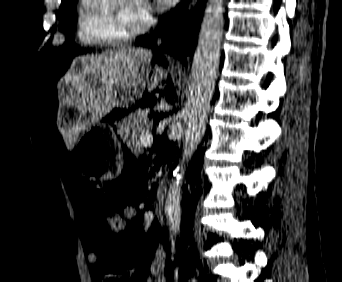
CT of the upper abdomen, portal venous phase, sagittal reconstruction, narrow liver window (level 100, width 160 HU).
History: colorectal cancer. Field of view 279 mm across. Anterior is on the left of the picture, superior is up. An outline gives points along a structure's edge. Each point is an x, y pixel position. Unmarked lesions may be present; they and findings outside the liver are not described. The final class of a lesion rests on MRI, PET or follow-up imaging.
Five marked areas are seen in the liver on this plane. Some of them are parts of one outlined lesion. (1) Irregular hypoattenuating mass, 4.3 x 2.2 cm, mainly in the left lobe, outline (141, 66) (142, 69) (150, 69) (151, 66) (153, 66) (154, 69) (156, 69) (153, 82) (145, 82) (143, 80) (142, 90) (139, 97) (133, 99) (130, 104) (121, 104) (112, 95) (112, 88) (114, 83) (133, 83) (135, 78) (140, 77) (139, 69) (141, 68). (2) 2.7 x 2.4 cm hypoattenuating lesion in the left hepatic lobe, about 50 HU, outline (66, 100) (68, 100) (69, 103) (79, 103) (83, 110) (89, 110) (89, 112) (91, 113) (91, 119) (87, 119) (86, 121) (80, 121) (79, 124) (73, 124) (72, 126) (62, 126) (60, 119) (60, 108) (61, 105) (66, 102). (3) 2.2 x 1.5 cm hypoattenuating focal lesion in the left lobe, subcapsular, about 70 HU, outline (61, 78) (64, 78) (65, 81) (70, 81) (71, 83) (77, 83) (78, 90) (81, 91) (80, 97) (75, 97) (74, 95) (66, 95) (65, 97) (60, 97) (58, 90) (58, 83) (61, 80). (4) Hypoattenuating focal lesion, 1.8 x 1.5 cm, about 75 HU, in the left liver lobe, outline (91, 71) (92, 73) (97, 73) (97, 75) (101, 76) (102, 78) (103, 85) (99, 87) (98, 90) (90, 90) (89, 87) (85, 87) (83, 85) (82, 78) (84, 73) (90, 73). (5) 1.9 x 1.3 cm hypoattenuating lesion in the left liver lobe, subcapsular, about 70 HU, outline (76, 56) (87, 56) (87, 58) (90, 59) (91, 61) (91, 63) (86, 64) (85, 68) (80, 73) (80, 75) (75, 75) (75, 73) (72, 72) (71, 70) (72, 61) (75, 60). Area 1's attenuation is about 65 HU; the adjacent liver is about 90 HU. On further imaging or long-term follow-up, all of them proved benign.